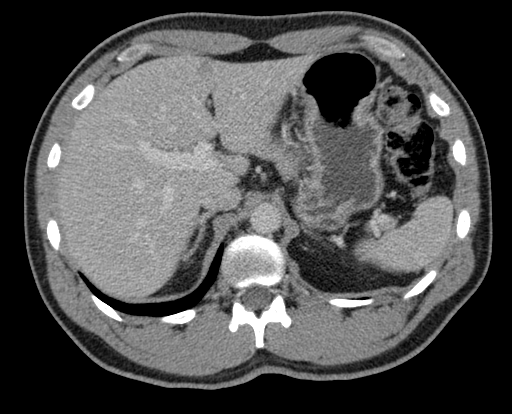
Abdominal CT with intravenous contrast, portal venous phase, three planes through one lesion, soft-tissue window, W 400 L 50.
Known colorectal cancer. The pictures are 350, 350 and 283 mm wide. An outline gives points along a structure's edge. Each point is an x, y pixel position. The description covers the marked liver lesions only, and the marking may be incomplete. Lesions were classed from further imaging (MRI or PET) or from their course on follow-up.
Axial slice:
Round hypoattenuating lesion in the left lobe, about 12 by 11 mm. It measures about 65 HU relative to about 90 HU in the background liver. Its outline runs through 203,57 211,61 214,69 204,74 199,74 197,71 198,66.
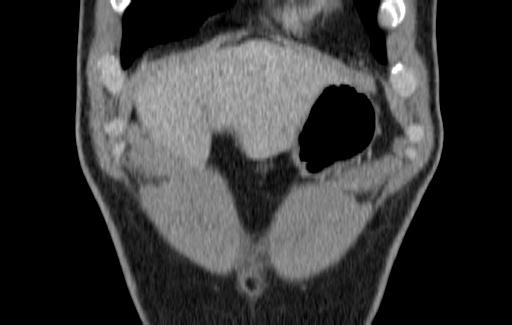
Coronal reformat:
12 by 9 mm. Its edge follows 198,102 206,102 207,105 210,105 210,107 213,109 211,110 211,113 198,113 198,108 195,106 198,105.
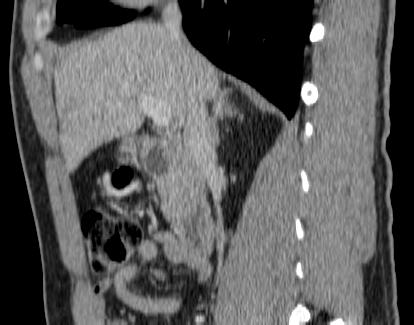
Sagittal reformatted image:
13 by 9 mm. Outline: 63,102 74,103 74,109 72,113 58,113 57,109 59,105 63,104.
Impression: Over all its slices, the lesion spans 14 mm transverse, 16 mm anteroposterior and 8 mm craniocaudal, volume about 0.67 mL.
Final class: Benign lesion.